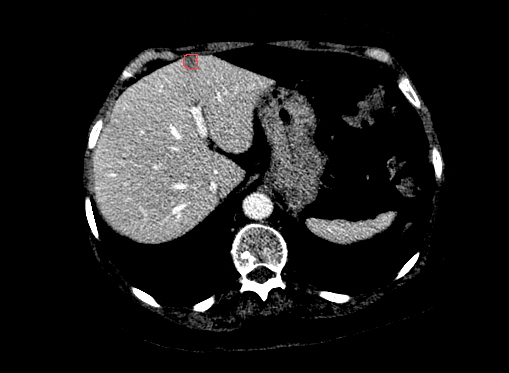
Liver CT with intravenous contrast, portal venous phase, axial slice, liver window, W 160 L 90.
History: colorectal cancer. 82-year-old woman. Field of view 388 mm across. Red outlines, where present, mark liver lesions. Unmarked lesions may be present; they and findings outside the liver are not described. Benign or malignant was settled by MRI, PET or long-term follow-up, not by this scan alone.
FINDINGS: Hypoattenuating focal lesion in the liver, about 10 by 8 mm. Its attenuation is about 75 HU; the background liver is about 115 HU.
Summary: Hypoattenuating focal lesion in the liver, 10 mm on this slice.
Outcome: On further imaging or long-term follow-up, it proved benign.